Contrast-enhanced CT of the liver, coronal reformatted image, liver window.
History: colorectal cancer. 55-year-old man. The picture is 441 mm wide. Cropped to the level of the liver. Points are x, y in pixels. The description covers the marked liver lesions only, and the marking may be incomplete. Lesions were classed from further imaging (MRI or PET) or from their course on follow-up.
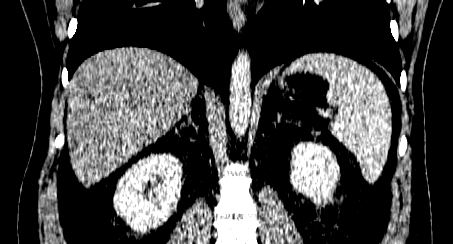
FINDINGS: This plane shows a markedly hypoattenuating lesion of about 12 x 9 mm in the right lobe. Its attenuation is about 0 HU; the background liver is about 50 HU. Position: (90, 96).
Summary: Markedly hypoattenuating lesion in the right lobe, up to 12 mm here.
Outcome: It was classed as benign on MRI, PET or follow-up.